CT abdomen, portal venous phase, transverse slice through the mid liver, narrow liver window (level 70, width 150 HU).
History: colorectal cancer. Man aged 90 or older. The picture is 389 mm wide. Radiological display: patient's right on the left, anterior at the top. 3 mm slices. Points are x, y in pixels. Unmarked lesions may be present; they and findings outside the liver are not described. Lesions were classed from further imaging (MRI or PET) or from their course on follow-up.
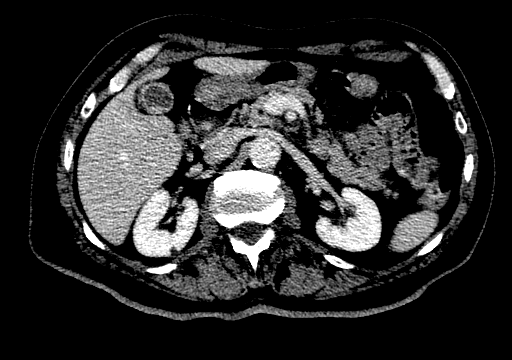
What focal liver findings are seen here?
This slice shows a hypoattenuating focal lesion of about 7 by 5 mm in the right liver lobe.
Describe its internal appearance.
It is too small to characterize on this CT alone.
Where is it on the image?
Position: (165, 136).
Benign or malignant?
On further imaging or long-term follow-up, it proved benign.